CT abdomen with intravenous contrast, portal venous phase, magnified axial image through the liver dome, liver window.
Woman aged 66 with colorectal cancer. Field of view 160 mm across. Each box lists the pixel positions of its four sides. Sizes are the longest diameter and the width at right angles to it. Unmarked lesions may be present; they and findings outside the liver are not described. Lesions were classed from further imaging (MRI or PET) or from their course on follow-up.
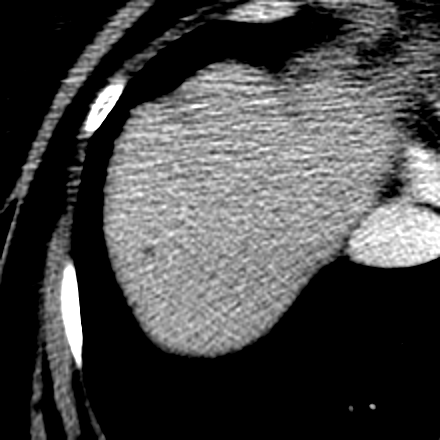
Description: Hypoattenuating lesion in the right liver lobe, near the hepatic dome, about 0.5 cm. It is under 1 cm, too small to characterize on CT. Its bounding box is left=140, top=246, right=153, bottom=257.
Summary: Hypoattenuating lesion in the right liver lobe, up to 0.5 cm here.
Outcome: It was classed as benign on MRI, PET or follow-up.